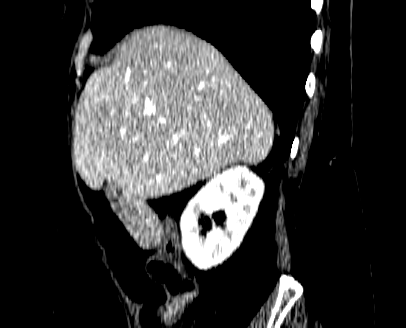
Portal venous liver CT, sagittal reformatted image, narrow liver window (level 80, width 150 HU).
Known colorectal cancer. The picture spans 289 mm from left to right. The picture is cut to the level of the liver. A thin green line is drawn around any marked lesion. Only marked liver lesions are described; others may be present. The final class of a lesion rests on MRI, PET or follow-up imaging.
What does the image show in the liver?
No focal lesion was marked in the liver shown. Liver attenuation is about 105 HU.